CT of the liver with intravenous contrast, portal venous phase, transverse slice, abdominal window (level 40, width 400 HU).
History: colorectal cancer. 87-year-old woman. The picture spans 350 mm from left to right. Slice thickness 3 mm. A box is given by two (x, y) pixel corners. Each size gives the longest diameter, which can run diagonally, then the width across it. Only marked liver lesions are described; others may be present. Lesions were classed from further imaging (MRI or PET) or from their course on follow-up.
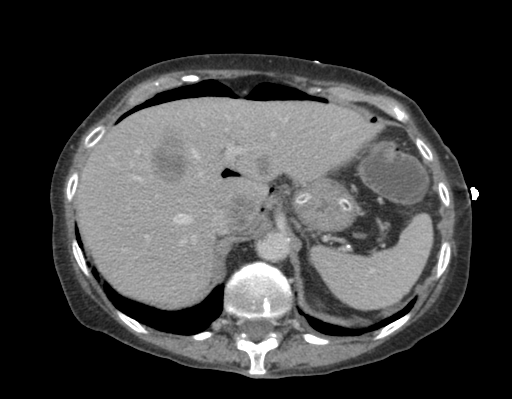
Three marked liver lesions are seen on this slice. (1) Rounded heterogeneous lesion, 3.3 x 3.0 cm, in the liver, within (150, 136)-(192, 183). (2) Oval hypoattenuating focal lesion, 2.6 x 1.9 cm, about 50 HU, in the liver, within (230, 196)-(256, 230). (3) 1.4 x 1.2 cm hypoattenuating lesion in the left hepatic lobe, about 50 HU, within (256, 156)-(272, 175). Lesion 1 measures mostly 40 to 60 HU, relative to about 90 HU in the background liver. All of them were classed as malignant.